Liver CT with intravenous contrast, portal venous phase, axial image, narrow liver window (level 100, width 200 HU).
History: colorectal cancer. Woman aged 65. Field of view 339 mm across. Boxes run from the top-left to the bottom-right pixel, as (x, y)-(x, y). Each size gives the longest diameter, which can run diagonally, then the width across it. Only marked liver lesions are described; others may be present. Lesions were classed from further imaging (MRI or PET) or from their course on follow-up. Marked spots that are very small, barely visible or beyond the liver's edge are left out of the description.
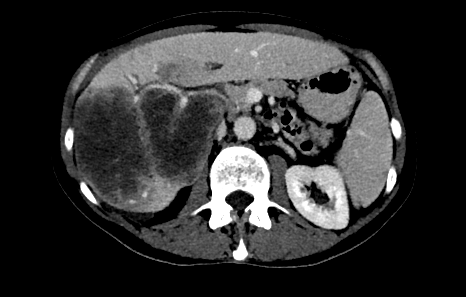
- Findings: This slice shows a heterogeneous mass lesion of about 12.0 x 8.4 cm mostly in the right hepatic lobe.
- Appearance: Most of it measures between 25 and 55 HU, relative to about 100 HU in the adjacent liver.
- Position: (73, 85)-(224, 198).
- Impression: Heterogeneous mass lesion mostly in the right hepatic lobe, up to 12.0 cm here.
- Outcome: It was classed as malignant on MRI, PET or follow-up.